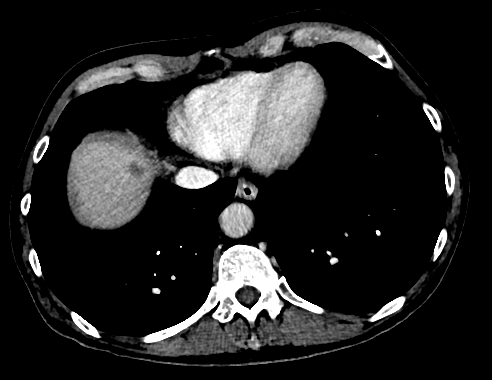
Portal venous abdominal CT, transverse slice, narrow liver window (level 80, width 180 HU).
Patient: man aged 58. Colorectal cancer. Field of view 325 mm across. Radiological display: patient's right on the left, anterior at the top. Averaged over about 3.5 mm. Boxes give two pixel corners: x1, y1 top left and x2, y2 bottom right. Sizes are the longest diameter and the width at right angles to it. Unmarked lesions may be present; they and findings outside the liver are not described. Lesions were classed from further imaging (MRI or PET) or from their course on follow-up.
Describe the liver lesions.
Hypoattenuating lesion in the right hepatic lobe, about 13 x 10 mm. This is a slice through the superior margin of the lesion.
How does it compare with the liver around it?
It has about 30 HU lower attenuation than the background liver (60 versus 90 HU).
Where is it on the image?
Position: x1=128 y1=159 x2=143 y2=176.
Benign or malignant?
It proved malignant.